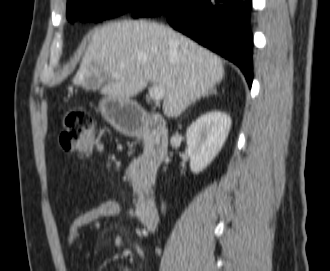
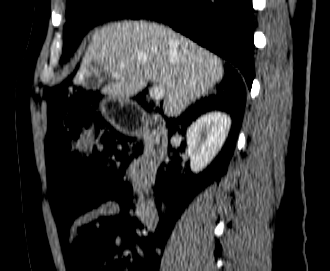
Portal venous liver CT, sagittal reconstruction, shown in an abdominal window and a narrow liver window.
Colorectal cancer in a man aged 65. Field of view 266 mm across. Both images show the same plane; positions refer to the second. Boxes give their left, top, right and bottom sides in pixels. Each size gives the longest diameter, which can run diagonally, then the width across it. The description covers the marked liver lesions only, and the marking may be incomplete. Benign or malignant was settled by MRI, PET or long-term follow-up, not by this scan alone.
Description: Heterogeneous focal lesion in the liver, subcapsular, about 2.5 x 2.2 cm. It measures mostly 40 to 80 HU, relative to about 95 HU in the background liver. Position: left=80, top=62, right=109, bottom=88.
Conclusion: Heterogeneous focal lesion of 2.5 cm in the liver.
Final classification: It proved benign.